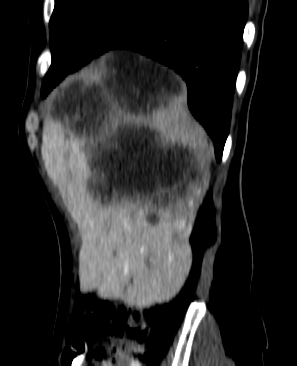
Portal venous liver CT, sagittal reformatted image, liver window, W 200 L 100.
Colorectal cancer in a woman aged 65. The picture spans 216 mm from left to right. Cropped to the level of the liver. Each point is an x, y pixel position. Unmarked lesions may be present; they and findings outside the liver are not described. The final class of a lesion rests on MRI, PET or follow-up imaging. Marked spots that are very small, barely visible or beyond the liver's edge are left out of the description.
Findings: This plane shows two marked areas that are joined on neighboring planes. (1) 119 x 111 mm heterogeneous lesion in the right hepatic lobe, extending to the liver capsule, at (133, 163). (2) 10 x 7 mm hypoattenuating lesion in the right liver lobe, about 50 HU, at (153, 218). Part 1's attenuation varies from about 20 to 50 HU, relative to about 95 HU in the adjacent liver.
Final class: Malignant lesion.